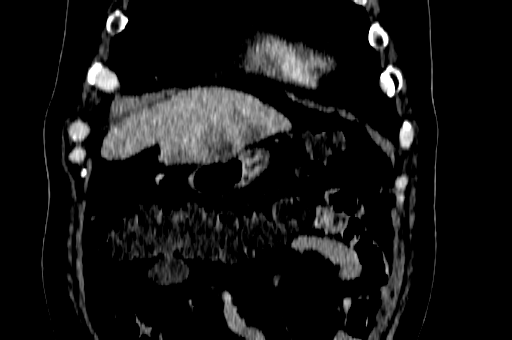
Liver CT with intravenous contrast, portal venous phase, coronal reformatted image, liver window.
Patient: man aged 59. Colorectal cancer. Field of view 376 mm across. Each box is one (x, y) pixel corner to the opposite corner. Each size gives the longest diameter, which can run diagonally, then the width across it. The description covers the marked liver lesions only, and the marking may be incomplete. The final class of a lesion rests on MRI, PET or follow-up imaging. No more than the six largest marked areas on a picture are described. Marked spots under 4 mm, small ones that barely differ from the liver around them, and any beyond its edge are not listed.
This plane shows at least four marked liver lesions. (1) Heterogeneous lesion, 31 by 14 mm, in the left hepatic lobe, within (198, 139) to (239, 157). (2) Hypoattenuating focal lesion, 18 by 14 mm, in the left lobe, within (241, 125) to (264, 143). (3) Hypoattenuating lesion, 15 by 7 mm, in the left lobe, subcapsular, with the plane passing through its posterior margin, within (169, 154) to (188, 162). (4) 10 by 6 mm mildly hypoattenuating lesion in the left liver lobe, within (231, 112) to (245, 119). Most of lesion 1 measures between 30 and 55 HU, relative to about 75 HU in the background liver. All of them were classed as malignant.